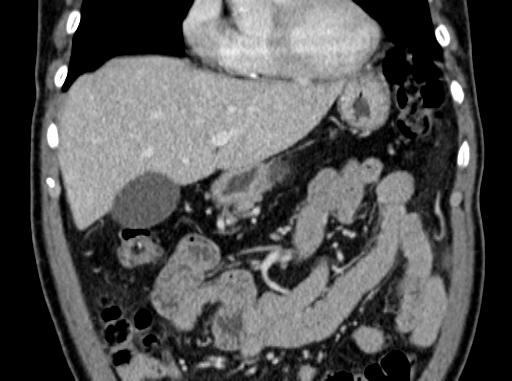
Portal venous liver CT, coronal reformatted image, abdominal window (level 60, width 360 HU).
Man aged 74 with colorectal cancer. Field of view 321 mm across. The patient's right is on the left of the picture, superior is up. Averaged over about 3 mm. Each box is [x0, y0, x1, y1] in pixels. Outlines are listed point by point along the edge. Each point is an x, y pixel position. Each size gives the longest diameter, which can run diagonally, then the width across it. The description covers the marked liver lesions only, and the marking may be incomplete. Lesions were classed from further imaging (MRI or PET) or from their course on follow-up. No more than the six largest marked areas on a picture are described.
Liver: No focal lesion was marked in the liver shown. Liver attenuation is about 115 HU.